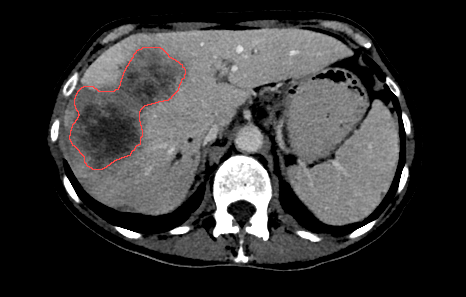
Liver CT with intravenous contrast, portal venous phase, axial slice, liver window.
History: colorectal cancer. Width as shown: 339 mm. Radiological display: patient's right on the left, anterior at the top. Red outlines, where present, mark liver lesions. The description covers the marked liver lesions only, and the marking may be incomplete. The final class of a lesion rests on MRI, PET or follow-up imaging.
Liver: Heterogeneous lesion mostly in the right hepatic lobe, about 10.0 x 6.0 cm. It measures mostly 30 to 75 HU, relative to about 105 HU in the background liver.
Impression: Heterogeneous lesion mostly in the right hepatic lobe, up to 10.0 cm here.
Outcome: On further imaging or long-term follow-up, it proved malignant.